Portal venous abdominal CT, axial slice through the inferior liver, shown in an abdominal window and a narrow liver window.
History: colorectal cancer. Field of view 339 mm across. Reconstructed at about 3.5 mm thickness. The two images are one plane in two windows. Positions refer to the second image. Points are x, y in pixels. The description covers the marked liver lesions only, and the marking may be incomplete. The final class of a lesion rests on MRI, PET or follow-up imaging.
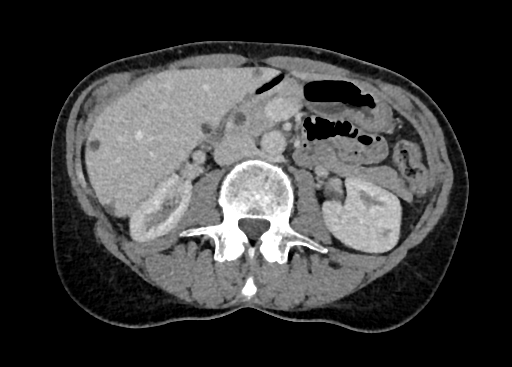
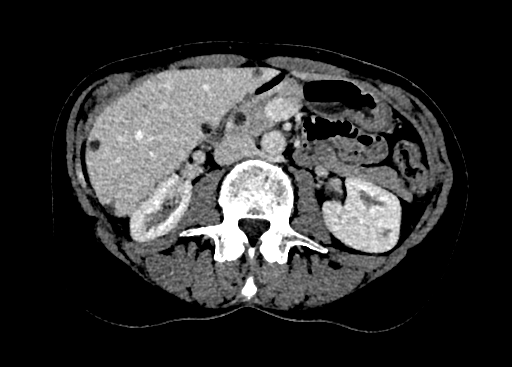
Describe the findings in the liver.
Three marked liver lesions are seen on this slice.
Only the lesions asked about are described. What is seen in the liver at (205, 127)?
Hypoattenuating lesion in the liver, about 6 mm. It is too small to characterize. MRI, PET or follow-up imaging showed it to be benign.
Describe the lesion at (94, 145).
Hypoattenuating focal lesion in the right lobe, inferiorly, about 8 x 6 mm. It proved to be benign.
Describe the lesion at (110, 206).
Hypoattenuating focal lesion in the right liver lobe, inferiorly, posteriorly, subcapsular, about 10 x 9 mm. This is a slice through the inferior margin of the lesion. It proved benign.